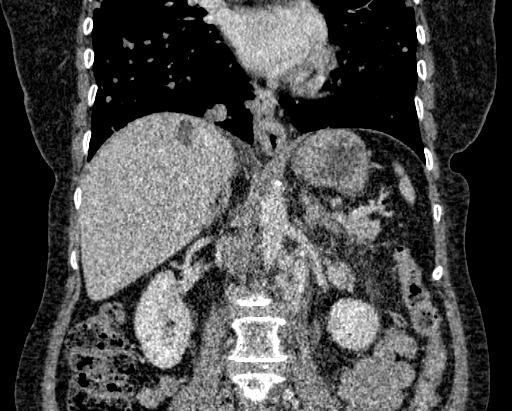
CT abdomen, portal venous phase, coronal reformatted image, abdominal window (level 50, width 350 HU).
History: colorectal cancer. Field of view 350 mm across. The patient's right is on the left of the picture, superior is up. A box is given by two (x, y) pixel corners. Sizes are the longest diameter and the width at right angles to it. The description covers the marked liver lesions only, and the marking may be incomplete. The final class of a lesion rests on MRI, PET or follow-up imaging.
FINDINGS: An ovoid hypoattenuating lesion is seen in the right lobe; it measures about 20 by 12 mm on this plane. Its attenuation is about 20 HU; the background liver is about 95 HU. Its margin is well defined. Position: (178, 120)-(194, 147).
Impression: Ovoid hypoattenuating lesion in the right lobe, 20 mm on this plane.
Outcome: On further imaging or long-term follow-up, it proved benign.